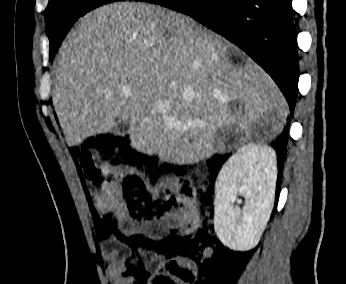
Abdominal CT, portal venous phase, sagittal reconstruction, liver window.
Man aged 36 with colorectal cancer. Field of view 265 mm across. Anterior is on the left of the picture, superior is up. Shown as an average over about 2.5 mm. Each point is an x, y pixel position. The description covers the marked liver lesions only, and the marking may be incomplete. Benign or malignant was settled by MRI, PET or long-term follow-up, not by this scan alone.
This plane shows six marked areas in the liver. Areas 1 and 4 are parts of one outlined lesion. (1) Heterogeneous lesion, 26 x 21 mm, in the right hepatic lobe, posteriorly, at (228, 135). (2) Oval hypoattenuating focal lesion, 27 x 20 mm, in the right liver lobe, posteriorly, at (262, 128). (3) 17 x 12 mm ovoid hypoattenuating focal lesion in the right lobe, posteriorly, subcapsular, at (236, 56). (4) 12 x 12 mm round hypoattenuating focal lesion in the right hepatic lobe, posteriorly, at (237, 106). (5) 10 x 8 mm hypoattenuating lesion in the right liver lobe, with the plane passing through its left margin, at (166, 31). (6) Hypoattenuating lesion, 6 mm, in the right liver lobe, with the plane passing through its right margin, at (190, 138). Area 1 measures mostly 35 to 65 HU, relative to about 85 HU in the background liver. All of them proved to be malignant.